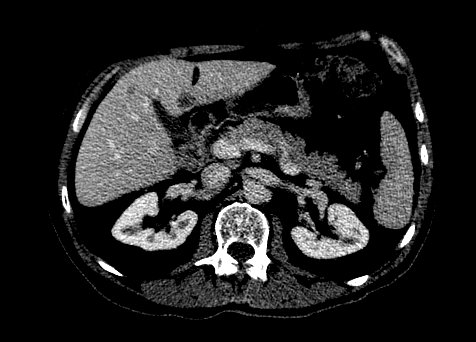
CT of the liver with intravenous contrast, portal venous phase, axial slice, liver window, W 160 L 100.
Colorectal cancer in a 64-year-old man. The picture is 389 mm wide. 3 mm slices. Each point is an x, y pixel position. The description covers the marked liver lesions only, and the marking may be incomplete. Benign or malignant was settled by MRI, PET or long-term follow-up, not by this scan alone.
This slice shows two marked liver lesions. (1) Hypoattenuating lesion, 1.3 x 1.2 cm, in the liver, at (185, 101). (2) 0.5 cm hypoattenuating lesion in the right liver lobe, at (131, 91). Lesion 2 is too small to characterize. Lesion 1 measures about 50 HU relative to about 100 HU in the background liver. MRI, PET or follow-up imaging showed both to be benign.